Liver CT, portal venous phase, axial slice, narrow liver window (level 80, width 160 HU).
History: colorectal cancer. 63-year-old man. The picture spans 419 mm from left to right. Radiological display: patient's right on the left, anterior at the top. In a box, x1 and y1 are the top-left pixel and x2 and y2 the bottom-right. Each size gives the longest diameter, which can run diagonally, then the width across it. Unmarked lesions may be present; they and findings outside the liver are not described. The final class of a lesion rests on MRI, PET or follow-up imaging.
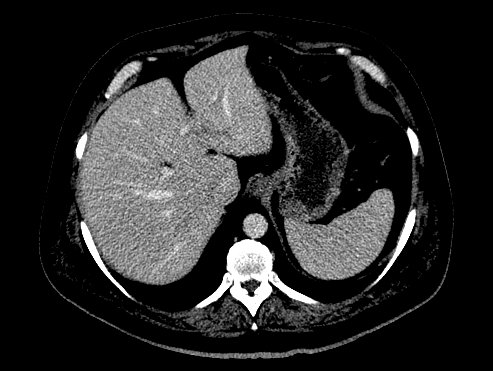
Description: No focal liver lesion is marked on this slice. The liver measures about 90 HU.